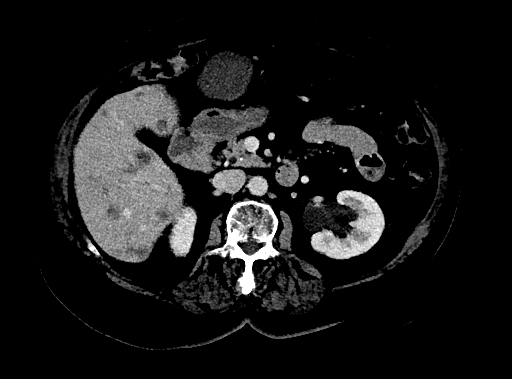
CT of the upper abdomen, portal venous phase, transverse slice, narrow liver window (level 70, width 160 HU).
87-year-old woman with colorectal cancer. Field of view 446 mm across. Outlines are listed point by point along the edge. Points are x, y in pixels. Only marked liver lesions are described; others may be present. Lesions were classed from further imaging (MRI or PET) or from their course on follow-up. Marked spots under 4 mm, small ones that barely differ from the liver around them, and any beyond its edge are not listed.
This slice shows at least six marked liver lesions. (1) 5.1 x 4.4 cm round hypoattenuating mass lesion in the left hepatic lobe, extending to the liver capsule, outline (225, 51) (238, 54) (240, 57) (242, 55) (246, 57) (252, 65) (251, 78) (246, 85) (245, 91) (231, 101) (204, 96) (204, 93) (201, 92) (197, 85) (198, 76) (202, 73) (201, 71) (206, 62) (215, 54). (2) 1.5 x 1.5 cm hypoattenuating lesion in the right liver lobe, about 40 HU, outline (140, 150) (149, 152) (152, 155) (151, 161) (149, 164) (144, 166) (140, 166) (137, 164) (135, 155). (3) Hypoattenuating lesion, 1.6 x 0.9 cm, about 45 HU, in the right lobe, outline (140, 247) (143, 247) (147, 250) (147, 253) (145, 256) (140, 257) (130, 252) (131, 248) (136, 249). (4) Hypoattenuating focal lesion, 1.2 x 0.8 cm, about 50 HU, in the right liver lobe, outline (110, 207) (118, 210) (118, 217) (115, 218) (108, 214) (108, 209). (5) 1.0 x 0.8 cm hypoattenuating focal lesion in the right hepatic lobe, about 45 HU, outline (161, 210) (167, 213) (167, 217) (165, 219) (161, 219) (157, 215) (157, 212). (6) 1.0 x 0.8 cm hypoattenuating focal lesion in the liver, outline (161, 120) (166, 122) (166, 126) (163, 130) (160, 130) (157, 126) (158, 122). Lesion 1 measures about 20 HU relative to about 80 HU in the background liver. All of them proved to be malignant.